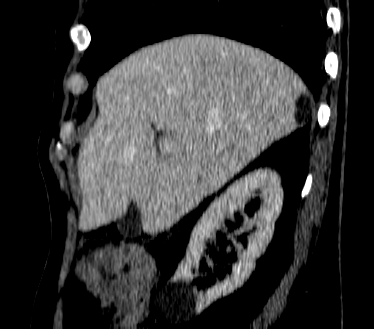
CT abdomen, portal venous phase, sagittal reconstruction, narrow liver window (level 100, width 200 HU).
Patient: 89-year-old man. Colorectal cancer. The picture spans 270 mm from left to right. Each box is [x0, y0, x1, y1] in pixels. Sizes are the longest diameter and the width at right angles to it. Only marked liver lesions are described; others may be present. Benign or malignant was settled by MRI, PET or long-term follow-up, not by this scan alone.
Findings: There is an oval markedly hypoattenuating lesion in the right lobe, posteriorly, subcapsular, measuring about 25 by 16 mm. It measures about 10 HU relative to about 105 HU in the background liver. It lies within [295, 91, 311, 124].
Impression: Oval markedly hypoattenuating lesion in the right lobe, 25 mm on this plane.
Outcome: Benign lesion.